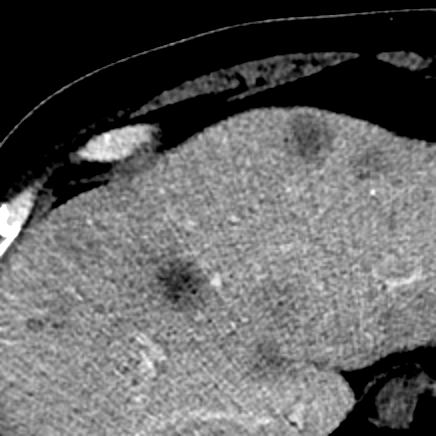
CT abdomen with intravenous contrast, portal venous phase, enlarged axial view, liver window.
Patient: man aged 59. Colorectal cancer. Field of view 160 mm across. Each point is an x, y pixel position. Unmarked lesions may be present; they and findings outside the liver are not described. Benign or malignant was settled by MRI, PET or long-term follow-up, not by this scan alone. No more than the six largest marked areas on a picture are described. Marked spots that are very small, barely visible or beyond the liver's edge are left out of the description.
FINDINGS: At least five marked liver lesions are seen on this slice. (1) 2.1 x 1.7 cm hypoattenuating focal lesion in the liver, at (183, 284). (2) Oval hypoattenuating lesion, 2.0 x 1.4 cm, in the left liver lobe, at (314, 138). (3) Hypoattenuating lesion, 1.5 x 1.0 cm, in the liver, with the slice passing through its inferior margin, at (274, 366). (4) 1.4 x 0.9 cm mildly hypoattenuating focal lesion in the left liver lobe, at (374, 163). (5) 0.7 x 0.5 cm hypoattenuating lesion in the right lobe, with the slice passing through its superior margin, at (34, 324). Lesion 1's attenuation is about 35 HU; the background liver is about 75 HU.
Conclusion: Multiple liver lesions in both lobes, up to 2.1 cm here. All are hypoattenuating to the liver.
Result of further work-up: All of them were malignant.